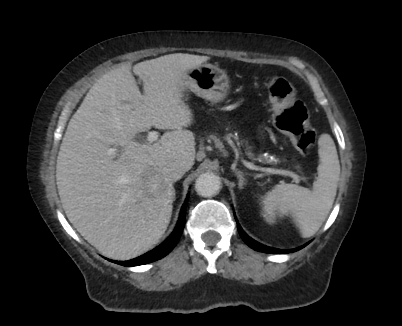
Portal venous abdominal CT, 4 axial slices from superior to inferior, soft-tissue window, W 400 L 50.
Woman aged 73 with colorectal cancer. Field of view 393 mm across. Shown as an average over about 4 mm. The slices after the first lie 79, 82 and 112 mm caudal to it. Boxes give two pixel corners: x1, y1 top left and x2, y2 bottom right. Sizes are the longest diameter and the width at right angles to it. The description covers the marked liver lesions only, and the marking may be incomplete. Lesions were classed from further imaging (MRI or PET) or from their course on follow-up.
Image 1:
There is a heterogeneous lesion in the liver, measuring about 36 x 28 mm. Most of it measures between 55 and 80 HU, relative to about 80 HU in the background liver. Position: x1=141 y1=165 x2=170 y2=198.
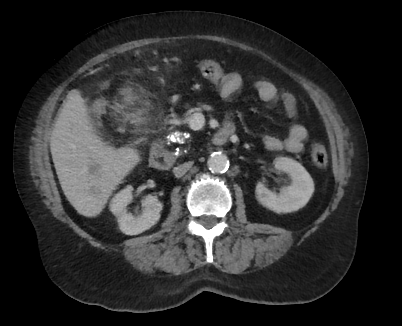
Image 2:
Two focal liver lesions are marked on this slice. (1) 15 x 13 mm round hypoattenuating lesion in the right hepatic lobe, within x1=87 y1=163 x2=101 y2=175. (2) 13 x 10 mm hypoattenuating focal lesion in the right lobe, within x1=89 y1=185 x2=102 y2=196. Lesion 1's attenuation is about 45 HU; the background liver is about 80 HU.
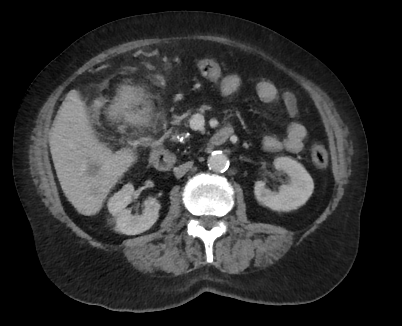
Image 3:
This slice shows two marked liver lesions. (1) 19 x 16 mm hypoattenuating lesion in the right lobe, within x1=84 y1=160 x2=101 y2=177. (2) Rounded hypoattenuating lesion, 11 x 10 mm, in the right lobe, within x1=88 y1=187 x2=99 y2=196. Lesion 1 measures about 40 HU relative to about 85 HU in the background liver.
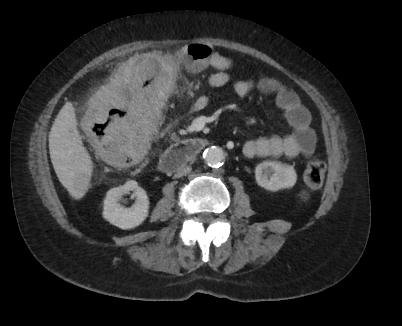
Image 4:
Two focal liver lesions are marked on this slice. (1) Mildly hypoattenuating lesion, 20 x 16 mm, in the right liver lobe, subcapsular, within x1=72 y1=172 x2=88 y2=191. (2) 6 mm hypoattenuating lesion in the right liver lobe, within x1=69 y1=128 x2=74 y2=133. Lesion 2 is too small to characterize. Lesion 1 measures about 70 HU relative to about 85 HU in the background liver.
Conclusion: Five liver lesions are marked in the scan. Over all its slices, the largest spans 30 mm transverse, 34 mm anteroposterior and 36 mm craniocaudal, volume about 15 mL. The combined volume of the marked lesions is about 22 mL.
Outcome: On further imaging or long-term follow-up, all of them proved benign.